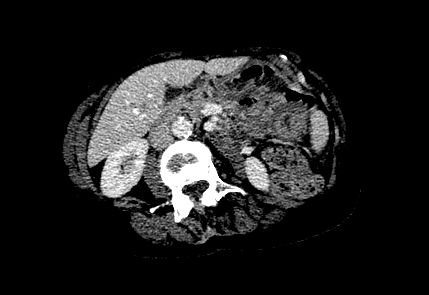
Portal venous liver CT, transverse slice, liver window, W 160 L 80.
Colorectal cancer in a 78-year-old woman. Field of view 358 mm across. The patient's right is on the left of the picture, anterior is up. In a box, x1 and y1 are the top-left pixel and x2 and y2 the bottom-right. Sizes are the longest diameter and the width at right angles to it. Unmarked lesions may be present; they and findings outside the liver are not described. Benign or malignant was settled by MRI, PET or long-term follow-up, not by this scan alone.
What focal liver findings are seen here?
A hypoattenuating lesion is seen in the liver; it measures about 7 mm on this slice.
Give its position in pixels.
Position: x1=140 y1=103 x2=147 y2=111.
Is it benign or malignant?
Malignant lesion.